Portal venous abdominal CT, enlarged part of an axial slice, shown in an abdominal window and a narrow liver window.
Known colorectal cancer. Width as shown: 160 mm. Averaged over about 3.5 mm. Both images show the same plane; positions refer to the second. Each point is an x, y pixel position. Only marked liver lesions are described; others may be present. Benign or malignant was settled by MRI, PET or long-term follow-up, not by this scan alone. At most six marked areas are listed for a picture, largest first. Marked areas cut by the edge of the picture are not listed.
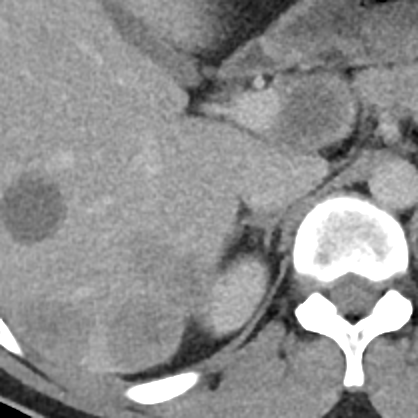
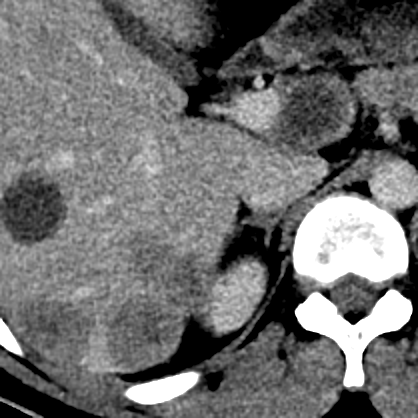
- Findings: This slice shows at least four marked liver lesions. (1) Oval hypoattenuating lesion, 29 x 21 mm, in the right lobe, posteriorly, at (52, 326). (2) 27 x 23 mm hypoattenuating lesion in the right liver lobe, posteriorly, at (139, 328). (3) 34 x 20 mm hypoattenuating lesion in the right lobe, posteriorly, at (152, 259). (4) Hypoattenuating lesion, 23 x 23 mm, in the liver, at (317, 112).
- Appearance: Lesion 1 measures about 55 HU relative to about 85 HU in the background liver.
- Impression: Multiple liver lesions, up to 34 mm here. All are hypoattenuating to the liver.
- Outcome: MRI, PET or follow-up imaging showed all of them to be malignant.